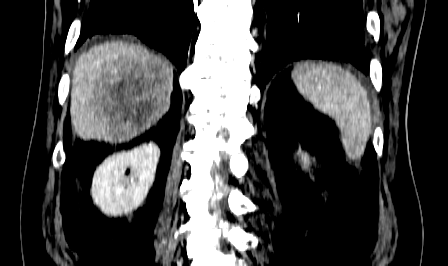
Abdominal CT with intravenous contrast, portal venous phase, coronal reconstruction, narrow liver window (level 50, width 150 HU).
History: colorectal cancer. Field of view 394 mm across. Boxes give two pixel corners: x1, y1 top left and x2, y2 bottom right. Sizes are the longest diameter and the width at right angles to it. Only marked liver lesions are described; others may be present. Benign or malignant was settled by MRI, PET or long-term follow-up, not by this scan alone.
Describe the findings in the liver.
A heterogeneous lesion is seen in the right lobe; it measures about 84 x 67 mm on this plane.
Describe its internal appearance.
Most of it measures between 30 and 55 HU, relative to about 75 HU in the background liver.
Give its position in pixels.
Its bounding box is x1=91 y1=59 x2=168 y2=140.
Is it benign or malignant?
MRI, PET or follow-up imaging showed it to be malignant.